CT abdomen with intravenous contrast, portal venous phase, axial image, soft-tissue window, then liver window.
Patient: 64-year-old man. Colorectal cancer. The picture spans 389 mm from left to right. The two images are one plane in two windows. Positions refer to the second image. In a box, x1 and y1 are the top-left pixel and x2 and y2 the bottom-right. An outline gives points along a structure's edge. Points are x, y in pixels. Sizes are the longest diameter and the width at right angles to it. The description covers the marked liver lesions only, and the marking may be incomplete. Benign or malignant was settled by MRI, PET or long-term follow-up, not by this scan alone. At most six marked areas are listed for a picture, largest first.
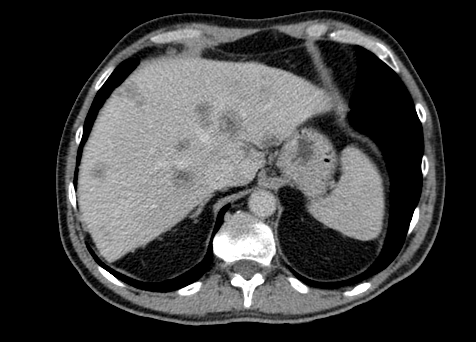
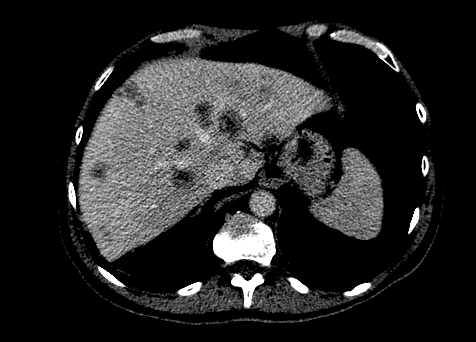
Description: Nine marked areas are seen in the liver on this slice. Areas 1 and 2 join outside this slice. (1) 24 x 21 mm rounded heterogeneous lesion in the left liver lobe, within x1=219 y1=110 x2=245 y2=138. (2) 33 x 19 mm heterogeneous mass lesion mainly in the left lobe, mostly 25 to 80 HU, outline 267,134 275,135 279,141 266,148 258,159 249,160 244,158 241,150 243,142 247,141 258,144. (3) 24 x 18 mm heterogeneous lesion in the liver, mostly 30 to 65 HU, within x1=170 y1=166 x2=194 y2=190. (4) Hypoattenuating lesion, 25 x 18 mm, in the liver, outline 132,83 134,83 136,91 142,93 145,97 145,103 142,106 136,107 131,98 119,97 117,95 118,91 122,90 124,87. (5) 22 x 14 mm oval hypoattenuating lesion in the liver, within x1=194 y1=102 x2=212 y2=127. (6) 17 x 13 mm mildly hypoattenuating lesion in the left hepatic lobe, within x1=230 y1=80 x2=248 y2=99. Area 1 measures mostly 35 to 65 HU, relative to about 100 HU in the background liver.
IMPRESSION: Multiple liver lesions in both lobes, up to 33 mm here.
Outcome: All of them were classed as benign on MRI, PET or follow-up.